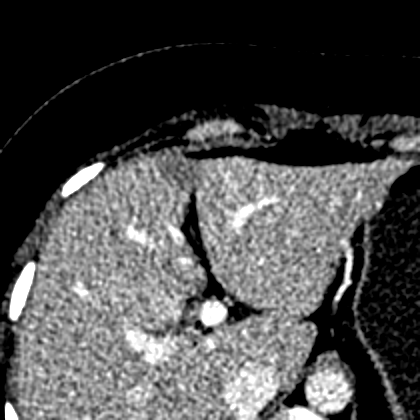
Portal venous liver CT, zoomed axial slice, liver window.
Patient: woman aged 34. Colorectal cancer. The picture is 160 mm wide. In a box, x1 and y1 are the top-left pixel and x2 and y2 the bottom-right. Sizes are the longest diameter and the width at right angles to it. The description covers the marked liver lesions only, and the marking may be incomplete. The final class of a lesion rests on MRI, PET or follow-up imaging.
FINDINGS: There is an oval hypoattenuating lesion in the liver, measuring about 17 x 12 mm. Its attenuation is about 80 HU; the background liver is about 120 HU. Position: x1=160 y1=154 x2=197 y2=189.
Conclusion: Oval hypoattenuating lesion in the liver, 17 mm on this slice.
Outcome: Benign lesion.